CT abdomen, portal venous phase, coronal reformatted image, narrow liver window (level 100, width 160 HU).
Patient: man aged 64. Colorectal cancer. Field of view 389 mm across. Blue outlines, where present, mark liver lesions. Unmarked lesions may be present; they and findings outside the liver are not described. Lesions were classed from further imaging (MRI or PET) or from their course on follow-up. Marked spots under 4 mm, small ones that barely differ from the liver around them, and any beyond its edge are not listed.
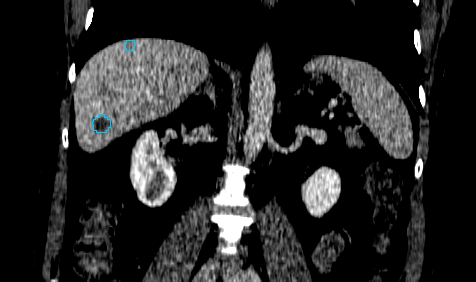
A hypoattenuating focal lesion is seen in the right hepatic lobe; it measures about 14 by 13 mm on this plane. Its attenuation is about 45 HU; the background liver is about 105 HU. It is well circumscribed. It was classed as benign on MRI, PET or follow-up.